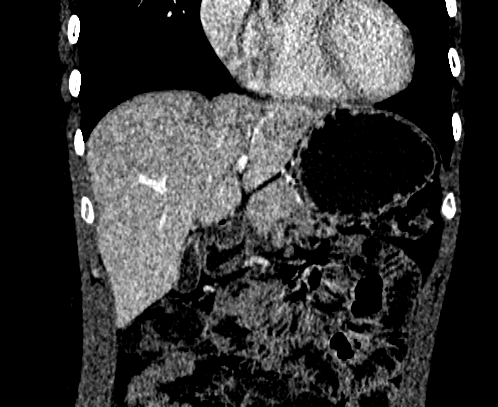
Abdominal CT with intravenous contrast, portal venous phase, coronal reformatted image, liver window, W 160 L 100.
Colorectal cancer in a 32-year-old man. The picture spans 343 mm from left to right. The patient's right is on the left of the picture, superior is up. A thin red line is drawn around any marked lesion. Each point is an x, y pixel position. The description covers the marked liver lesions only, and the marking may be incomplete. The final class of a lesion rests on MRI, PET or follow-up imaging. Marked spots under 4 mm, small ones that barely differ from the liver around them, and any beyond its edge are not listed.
FINDINGS: No liver lesion is outlined on this plane.